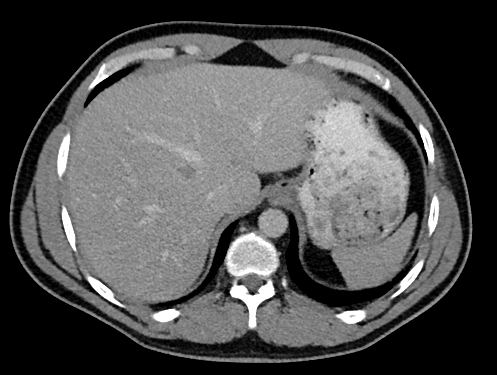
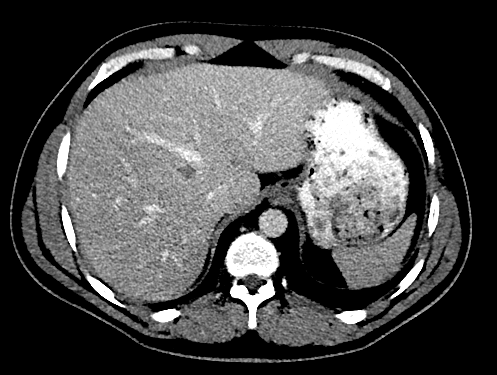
CT abdomen, portal venous phase, transverse slice, soft-tissue window, then liver window.
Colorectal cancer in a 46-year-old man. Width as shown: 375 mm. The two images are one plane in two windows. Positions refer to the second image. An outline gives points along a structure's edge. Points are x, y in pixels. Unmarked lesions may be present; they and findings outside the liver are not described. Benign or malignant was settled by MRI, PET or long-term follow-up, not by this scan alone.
Liver: There is an oval hypoattenuating lesion in the liver, measuring about 1.5 x 1.0 cm. Its attenuation is about 60 HU; the background liver is about 90 HU. Outline: 185,164 190,164 195,170 195,172 187,177 184,177 182,172 176,169 177,167 181,165 184,166.
Summary: Oval hypoattenuating lesion in the liver, up to 1.5 cm here.
Final class: It proved benign.